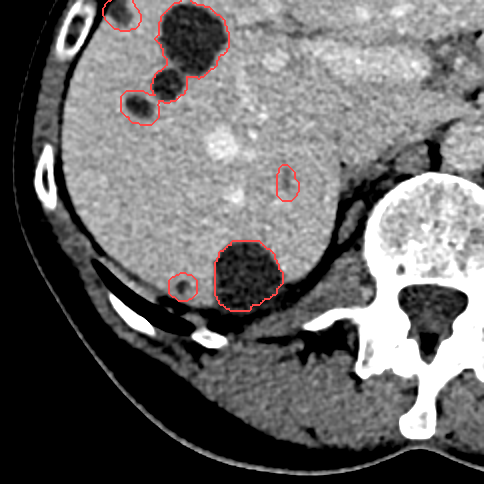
CT abdomen with intravenous contrast, portal venous phase, enlarged axial view, narrow liver window (level 80, width 200 HU).
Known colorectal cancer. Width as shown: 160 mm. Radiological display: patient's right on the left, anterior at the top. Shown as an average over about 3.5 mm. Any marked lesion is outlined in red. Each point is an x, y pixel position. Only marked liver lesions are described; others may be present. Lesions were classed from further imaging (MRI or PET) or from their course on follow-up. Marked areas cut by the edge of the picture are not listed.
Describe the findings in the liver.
At least four marked liver lesions are seen on this slice. (1) Rounded markedly hypoattenuating focal lesion, 23 x 21 mm, in the right liver lobe, posteriorly, subcapsular, at (246, 273). (2) 11 x 7 mm oval markedly hypoattenuating focal lesion in the right lobe, at (141, 108). (3) 6 mm hypoattenuating focal lesion in the right lobe, posteriorly, at (183, 287). (4) Hypoattenuating focal lesion, 8 x 4 mm, in the right lobe, at (287, 186). Lesions 3 and 4 are too small to characterize on this CT alone.
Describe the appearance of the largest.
Lesion 1 measures about 10 HU relative to about 110 HU in the background liver. It is well circumscribed.
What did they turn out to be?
All of them proved benign.